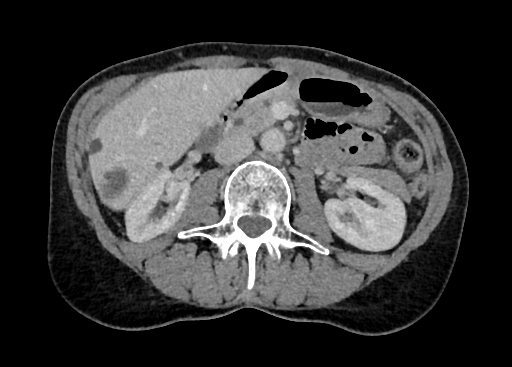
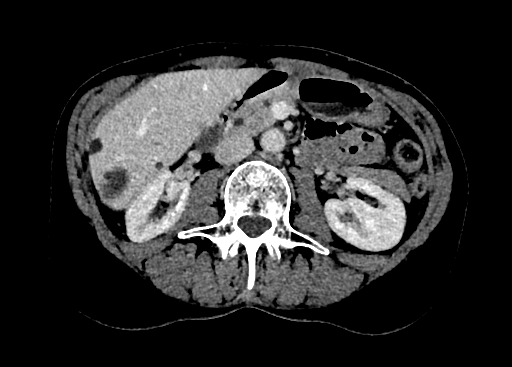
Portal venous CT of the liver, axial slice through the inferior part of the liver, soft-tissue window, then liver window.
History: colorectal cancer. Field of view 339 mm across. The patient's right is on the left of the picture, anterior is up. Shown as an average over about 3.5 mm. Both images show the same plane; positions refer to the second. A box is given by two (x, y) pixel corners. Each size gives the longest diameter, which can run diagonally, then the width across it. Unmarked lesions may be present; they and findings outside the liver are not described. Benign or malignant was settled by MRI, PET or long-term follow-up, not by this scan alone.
Description: Two marked liver lesions are seen on this slice. (1) 2.2 x 1.4 cm ovoid hypoattenuating focal lesion in the right lobe, inferiorly, within (103, 168)-(126, 197). (2) 1.1 x 0.9 cm markedly hypoattenuating lesion in the right hepatic lobe, inferiorly, about 5 HU, within (89, 138)-(102, 153). Lesion 1 has about 80 HU lower attenuation than the background liver (30 versus 110 HU).
Impression: Two liver lesions in the right lobe, the larger 2.2 cm on this slice.
Outcome: Both were classed as benign on MRI, PET or follow-up.